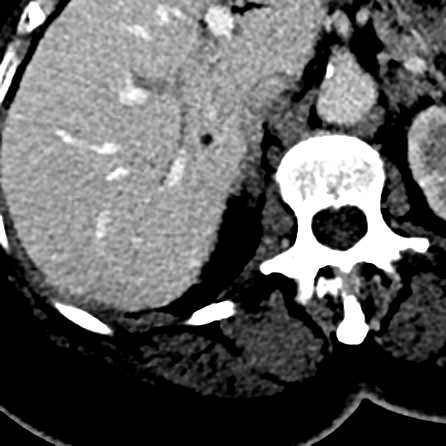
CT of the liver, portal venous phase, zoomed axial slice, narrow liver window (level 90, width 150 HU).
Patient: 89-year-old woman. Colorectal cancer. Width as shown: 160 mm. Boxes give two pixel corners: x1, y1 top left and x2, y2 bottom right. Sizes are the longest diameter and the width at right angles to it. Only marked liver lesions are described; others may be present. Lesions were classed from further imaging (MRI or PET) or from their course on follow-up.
There is a hypoattenuating lesion in the right lobe, measuring about 6 mm. It is too small to characterize. Its bounding box is x1=198 y1=132 x2=213 y2=147. MRI, PET or follow-up imaging showed it to be benign.